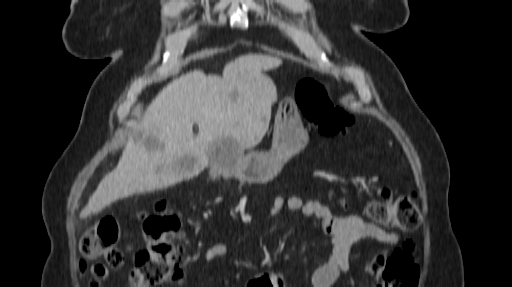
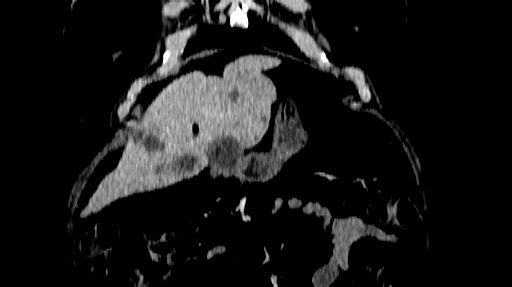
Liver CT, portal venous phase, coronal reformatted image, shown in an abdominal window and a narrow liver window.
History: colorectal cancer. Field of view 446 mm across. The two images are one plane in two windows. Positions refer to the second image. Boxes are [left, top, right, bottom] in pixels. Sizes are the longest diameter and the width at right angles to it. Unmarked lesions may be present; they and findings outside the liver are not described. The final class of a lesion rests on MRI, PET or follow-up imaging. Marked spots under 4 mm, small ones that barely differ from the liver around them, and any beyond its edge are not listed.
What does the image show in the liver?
This plane shows at least six marked areas in the liver.
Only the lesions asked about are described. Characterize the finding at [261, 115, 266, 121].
Hypoattenuating focal lesion in the left liver lobe, about 7 mm. It is too small to characterize. MRI, PET or follow-up imaging showed it to be malignant.
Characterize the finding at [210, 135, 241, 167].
Hypoattenuating mass lesion in the left lobe, about 30 x 30 mm. This is a plane through the posterior margin of the lesion. Its attenuation is about 30 HU; the background liver is about 80 HU. It proved malignant.
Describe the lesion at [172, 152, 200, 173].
Hypoattenuating focal lesion in the liver, about 26 x 18 mm. This plane passes through the posterior margin of the lesion. It has about 40 HU lower attenuation than the background liver (40 versus 80 HU). It was classed as malignant.